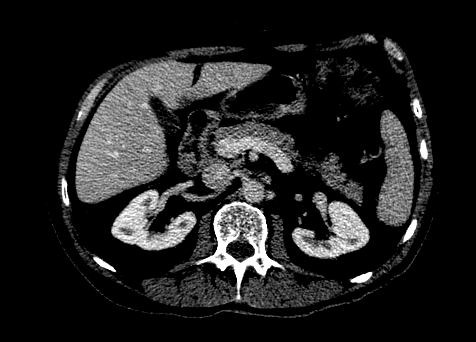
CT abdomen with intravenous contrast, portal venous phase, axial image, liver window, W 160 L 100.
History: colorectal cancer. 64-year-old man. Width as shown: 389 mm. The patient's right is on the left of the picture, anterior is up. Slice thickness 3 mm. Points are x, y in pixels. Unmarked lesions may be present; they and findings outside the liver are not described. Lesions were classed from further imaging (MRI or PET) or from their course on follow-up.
- Findings: Hypoattenuating focal lesion in the liver, subcapsular, about 11 x 9 mm.
- Appearance: It has about 50 HU lower attenuation than the background liver (50 versus 100 HU).
- Position: (185, 101).
- Impression: Hypoattenuating focal lesion in the liver, up to 11 mm here.
- Outcome: On further imaging or long-term follow-up, it proved benign.